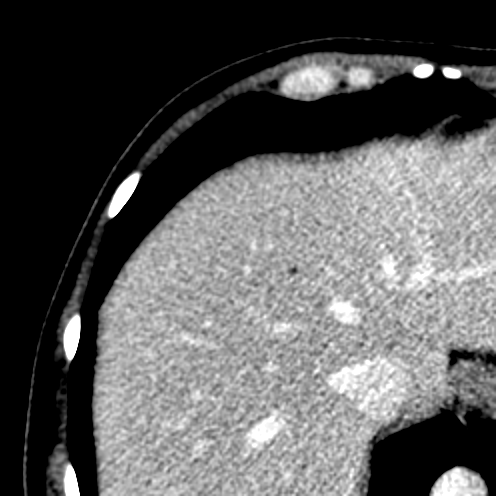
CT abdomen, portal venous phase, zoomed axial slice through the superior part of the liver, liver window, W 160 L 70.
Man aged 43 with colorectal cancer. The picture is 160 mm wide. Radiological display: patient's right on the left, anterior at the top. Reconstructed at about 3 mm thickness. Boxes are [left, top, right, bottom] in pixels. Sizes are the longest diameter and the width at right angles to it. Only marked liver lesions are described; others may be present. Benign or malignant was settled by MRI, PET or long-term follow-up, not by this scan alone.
Description: There is a hypoattenuating focal lesion in the liver, measuring about 0.4 cm. It is too small to characterize on this CT alone. It lies within [288, 264, 297, 275].
IMPRESSION: Hypoattenuating focal lesion in the liver, 0.4 cm on this slice.
Outcome: On further imaging or long-term follow-up, it proved benign.